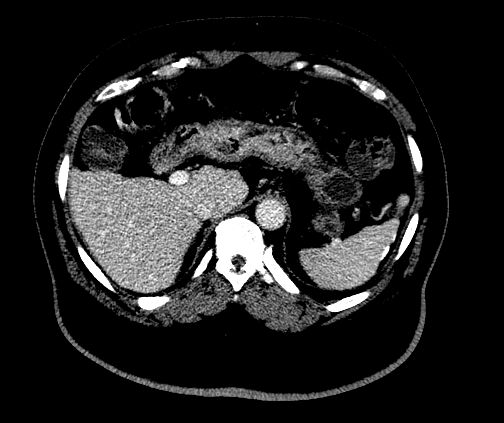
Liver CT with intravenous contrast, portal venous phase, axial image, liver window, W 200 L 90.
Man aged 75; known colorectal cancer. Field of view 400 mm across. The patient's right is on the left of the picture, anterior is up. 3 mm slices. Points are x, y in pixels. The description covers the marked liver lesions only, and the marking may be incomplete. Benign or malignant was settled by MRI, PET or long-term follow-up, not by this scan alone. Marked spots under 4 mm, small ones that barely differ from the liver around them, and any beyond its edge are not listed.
No liver lesion is outlined on this slice. The liver measures about 115 HU.